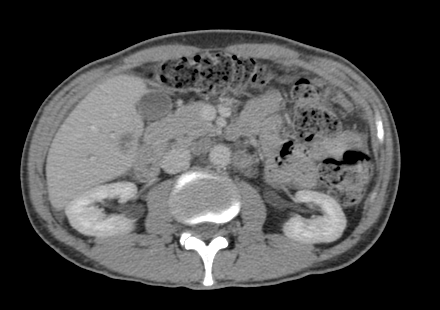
CT of the upper abdomen with intravenous contrast, portal venous phase, axial, coronal and sagittal views through a lesion, soft-tissue window.
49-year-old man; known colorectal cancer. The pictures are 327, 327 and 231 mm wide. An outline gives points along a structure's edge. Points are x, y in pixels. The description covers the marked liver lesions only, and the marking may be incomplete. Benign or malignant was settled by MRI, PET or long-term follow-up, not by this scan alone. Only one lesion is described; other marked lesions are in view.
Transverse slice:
This slice shows an ovoid hypoattenuating focal lesion of about 21 x 11 mm in the right lobe. It measures about 55 HU relative to about 95 HU in the background liver. Its edge follows 125,129 135,135 132,151 127,156 123,156 120,151 121,136.
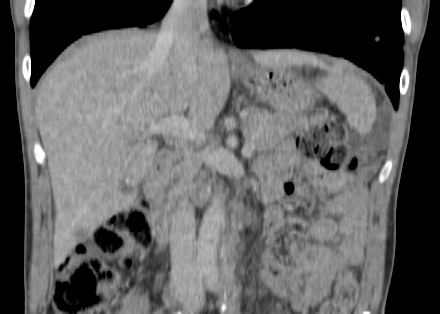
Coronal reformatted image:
15 x 12 mm. Its outline runs through 120,177 133,178 129,180 134,184 133,193 121,193 121,191 118,189 120,183 117,181 120,180.
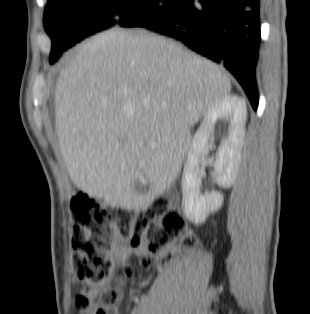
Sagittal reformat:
18 x 13 mm. Outline: 135,177 147,177 148,180 152,180 152,184 149,185 148,193 135,193 134,188 129,187 129,183 131,183 132,180 135,179.
Conclusion: Over all its slices, the lesion spans 14 mm transverse, 21 mm anteroposterior and 12 mm craniocaudal, volume about 1.6 mL.
Outcome: It proved malignant.